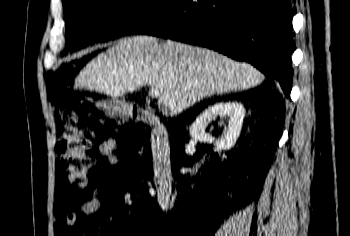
CT of the liver, sagittal reformat, liver window, W 180 L 40.
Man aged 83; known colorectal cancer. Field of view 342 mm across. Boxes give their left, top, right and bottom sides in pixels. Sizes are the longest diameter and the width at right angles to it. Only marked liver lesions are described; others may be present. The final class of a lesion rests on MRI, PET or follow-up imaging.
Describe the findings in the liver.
Two focal liver lesions are marked on this plane.
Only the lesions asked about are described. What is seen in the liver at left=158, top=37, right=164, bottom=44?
Hypoattenuating lesion in the right lobe, subcapsular, about 0.8 cm. It is too small to characterize. MRI, PET or follow-up imaging showed it to be benign.
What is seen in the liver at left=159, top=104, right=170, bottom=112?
Hypoattenuating focal lesion in the right lobe, in its inferior part, subcapsular, about 1.1 x 0.9 cm. Its attenuation is about 30 HU; the background liver is about 70 HU. It was classed as benign.